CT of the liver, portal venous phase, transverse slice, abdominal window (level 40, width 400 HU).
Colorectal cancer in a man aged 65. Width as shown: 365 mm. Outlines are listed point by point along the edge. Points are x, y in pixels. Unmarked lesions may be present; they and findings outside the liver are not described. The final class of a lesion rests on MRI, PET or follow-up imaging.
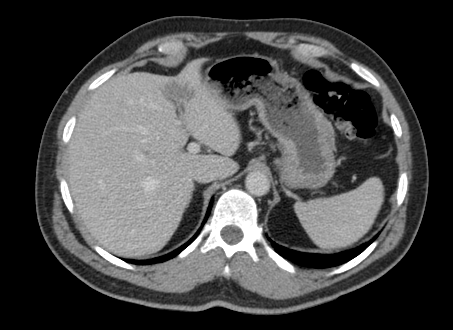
Liver: An ovoid hypoattenuating focal lesion is seen in the liver; it measures about 27 by 20 mm on this slice. Its attenuation is about 50 HU; the background liver is about 95 HU. Its outline runs through (171, 79) (177, 79) (191, 85) (194, 88) (193, 96) (185, 101) (176, 103) (171, 102) (165, 98) (162, 93) (162, 87) (166, 81).
Summary: Ovoid hypoattenuating focal lesion in the liver, up to 27 mm here.
Outcome: Benign lesion.